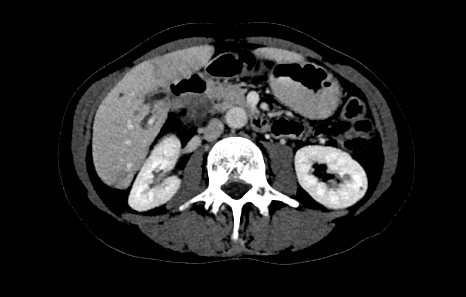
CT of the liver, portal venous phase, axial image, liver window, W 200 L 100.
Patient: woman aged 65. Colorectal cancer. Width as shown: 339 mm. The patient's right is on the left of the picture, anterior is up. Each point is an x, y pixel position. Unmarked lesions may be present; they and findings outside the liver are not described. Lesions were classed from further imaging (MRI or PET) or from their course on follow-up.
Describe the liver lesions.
Two marked liver lesions are seen on this slice. (1) 20 by 16 mm hypoattenuating lesion in the liver, with the slice passing through its inferior margin, at (198, 106). (2) Hypoattenuating lesion, 5 mm, in the right hepatic lobe, at (121, 94). Lesion 2 is too small to characterize on this CT alone.
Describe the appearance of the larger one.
Lesion 1 measures about 60 HU relative to about 95 HU in the adjacent liver.
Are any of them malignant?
Lesion 1 was malignant; lesion 2 was benign.